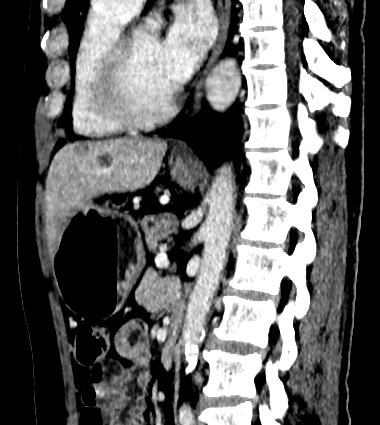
CT abdomen with intravenous contrast, portal venous phase, sagittal reformat, liver window.
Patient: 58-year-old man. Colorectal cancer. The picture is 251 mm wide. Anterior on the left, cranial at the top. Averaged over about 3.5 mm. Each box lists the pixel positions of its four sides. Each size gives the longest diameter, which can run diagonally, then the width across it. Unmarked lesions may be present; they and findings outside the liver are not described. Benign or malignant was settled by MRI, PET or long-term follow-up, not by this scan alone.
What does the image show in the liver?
Two marked liver lesions are seen on this plane.
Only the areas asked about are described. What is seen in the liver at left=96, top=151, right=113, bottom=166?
Hypoattenuating focal lesion in the left liver lobe, about 12 x 9 mm. It has about 55 HU lower attenuation than the background liver (45 versus 100 HU). It proved malignant.
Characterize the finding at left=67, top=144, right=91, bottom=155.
Hypoattenuating lesion in the left hepatic lobe, about 16 x 9 mm. It has about 25 HU lower attenuation than the background liver (80 versus 105 HU). It was classed as malignant.